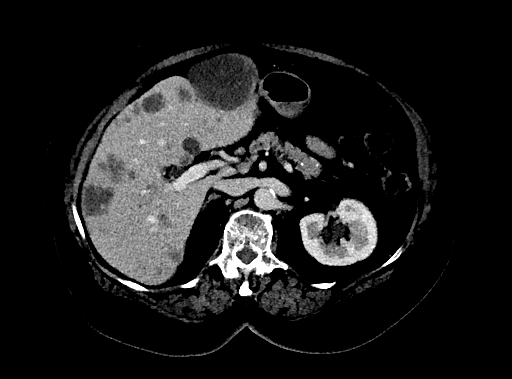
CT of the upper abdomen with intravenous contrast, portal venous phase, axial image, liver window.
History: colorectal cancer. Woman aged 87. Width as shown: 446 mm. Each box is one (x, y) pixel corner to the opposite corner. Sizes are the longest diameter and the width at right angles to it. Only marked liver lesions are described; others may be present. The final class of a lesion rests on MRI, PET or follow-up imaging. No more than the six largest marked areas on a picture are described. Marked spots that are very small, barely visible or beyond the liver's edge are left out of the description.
At least ten marked areas are seen in the liver on this slice. Areas 2 and 4 are parts of one outlined lesion. (1) Markedly hypoattenuating lesion, 60 x 49 mm, mostly in the left hepatic lobe, extending to the liver capsule, within (187, 54) to (254, 108). (2) 28 x 28 mm hypoattenuating lesion in the right hepatic lobe, within (83, 185) to (113, 215). (3) Round hypoattenuating focal lesion, 21 x 18 mm, in the liver, within (142, 93) to (165, 112). (4) Hypoattenuating lesion, 21 x 14 mm, in the right lobe, within (100, 163) to (124, 179). (5) Hypoattenuating focal lesion, 16 x 13 mm, in the liver, within (183, 138) to (198, 155). (6) 16 x 13 mm hypoattenuating lesion in the liver, within (177, 88) to (193, 101). Area 1 measures about 20 HU relative to about 80 HU in the background liver. Areas 1, 2, 3, 4 and 6 were malignant; area 5 was benign.